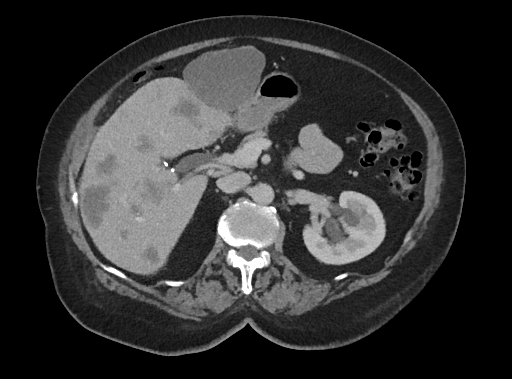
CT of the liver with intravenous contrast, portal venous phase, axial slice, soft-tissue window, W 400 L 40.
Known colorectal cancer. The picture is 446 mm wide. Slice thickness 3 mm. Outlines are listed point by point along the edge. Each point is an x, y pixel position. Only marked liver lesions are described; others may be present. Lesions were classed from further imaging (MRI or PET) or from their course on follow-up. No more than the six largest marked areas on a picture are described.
- Findings: This slice shows nine marked areas in the liver. Some of them join outside this slice. (1) Markedly hypoattenuating lesion, 72 x 52 mm, mostly in the left hepatic lobe, extending to the liver capsule, outline 243,48 252,48 257,50 263,56 264,62 259,71 257,84 253,93 238,106 230,108 221,108 206,104 186,84 185,82 186,70 189,65 197,57 206,54 218,53 230,49 242,49. (2) 39 x 25 mm oval hypoattenuating lesion in the right liver lobe, about 30 HU, outline 93,185 96,186 106,185 110,189 108,200 109,204 107,210 103,212 102,221 97,227 91,226 86,222 85,212 83,208 84,191 86,188. (3) 27 x 22 mm hypoattenuating lesion in the liver, about 35 HU, outline 180,99 192,99 197,101 200,104 200,111 195,119 189,120 185,117 175,115 171,112 172,108. (4) Hypoattenuating lesion, 28 x 22 mm, about 40 HU, in the right hepatic lobe, outline 107,155 114,155 117,160 118,167 111,177 111,179 116,182 115,185 111,184 108,177 99,177 96,173 97,164. (5) Rounded hypoattenuating focal lesion, 22 x 20 mm, about 55 HU, in the right liver lobe, outline 148,179 158,182 163,185 163,198 159,203 155,203 150,200 144,200 141,198 141,192 143,189 144,183. (6) 17 x 14 mm hypoattenuating lesion in the right lobe, about 35 HU, outline 148,246 152,246 157,250 160,257 160,260 157,263 152,263 142,256.
- Appearance: Area 1 has about 65 HU lower attenuation than the background liver (15 versus 80 HU).
- Impression: Multiple liver lesions, up to 72 mm here. All are hypoattenuating to the liver.
- Outcome: All of them proved malignant.